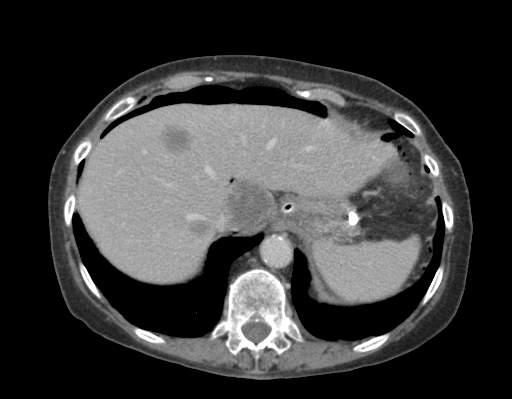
Abdominal CT with intravenous contrast, portal venous phase, three planes through one lesion, soft-tissue window, W 400 L 40.
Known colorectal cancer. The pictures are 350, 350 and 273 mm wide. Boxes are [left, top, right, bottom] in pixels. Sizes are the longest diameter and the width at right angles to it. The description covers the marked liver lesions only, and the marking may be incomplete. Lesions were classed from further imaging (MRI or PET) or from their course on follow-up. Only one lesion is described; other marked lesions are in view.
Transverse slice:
Hypoattenuating mass lesion in the liver, about 37 by 31 mm. Its attenuation is about 35 HU; the background liver is about 90 HU. Position: [225, 181, 271, 230].
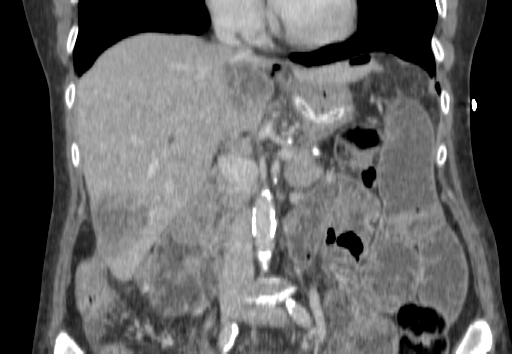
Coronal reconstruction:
36 by 33 mm. Position: [225, 61, 271, 110].
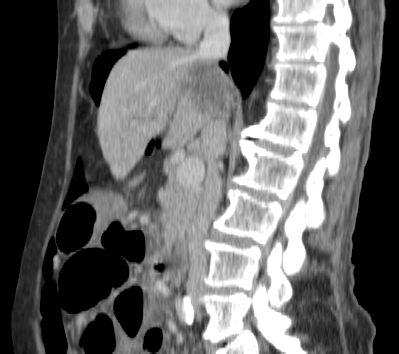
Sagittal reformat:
43 by 32 mm. Position: [181, 61, 231, 113].
Summary: Over all its slices, the lesion spans 33 mm transverse, 35 mm anteroposterior and 36 mm craniocaudal, volume about 19 mL.
Final class: Malignant.